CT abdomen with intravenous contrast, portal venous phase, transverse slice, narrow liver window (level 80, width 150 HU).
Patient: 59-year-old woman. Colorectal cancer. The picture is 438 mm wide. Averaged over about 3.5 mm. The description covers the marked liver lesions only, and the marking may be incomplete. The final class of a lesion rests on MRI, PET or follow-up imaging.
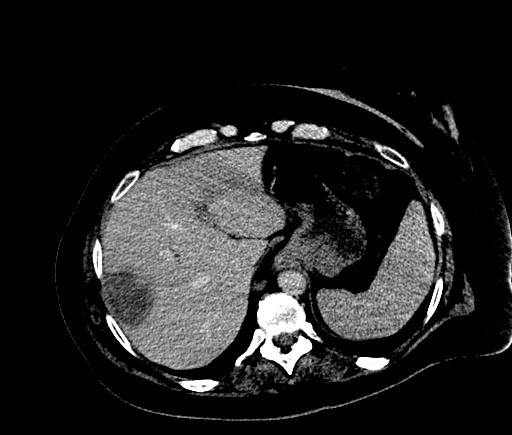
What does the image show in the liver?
There is a hypoattenuating mass lesion in the right lobe, measuring about 5.4 x 4.3 cm.
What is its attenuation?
Its attenuation is about 50 HU; the background liver is about 85 HU.
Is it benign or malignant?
It was classed as benign on MRI, PET or follow-up.